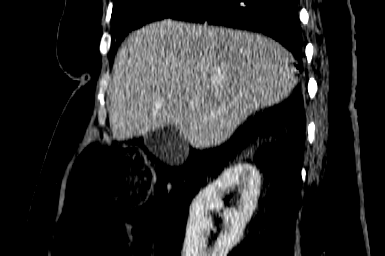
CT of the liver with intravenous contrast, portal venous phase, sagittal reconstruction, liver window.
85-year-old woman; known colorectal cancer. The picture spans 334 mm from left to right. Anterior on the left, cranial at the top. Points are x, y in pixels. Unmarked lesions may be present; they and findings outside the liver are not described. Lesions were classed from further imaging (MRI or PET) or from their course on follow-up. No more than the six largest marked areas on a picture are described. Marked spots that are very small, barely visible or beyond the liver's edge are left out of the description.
{"findings": "No focal liver lesion is marked on this plane. Liver attenuation is about 75 HU."}